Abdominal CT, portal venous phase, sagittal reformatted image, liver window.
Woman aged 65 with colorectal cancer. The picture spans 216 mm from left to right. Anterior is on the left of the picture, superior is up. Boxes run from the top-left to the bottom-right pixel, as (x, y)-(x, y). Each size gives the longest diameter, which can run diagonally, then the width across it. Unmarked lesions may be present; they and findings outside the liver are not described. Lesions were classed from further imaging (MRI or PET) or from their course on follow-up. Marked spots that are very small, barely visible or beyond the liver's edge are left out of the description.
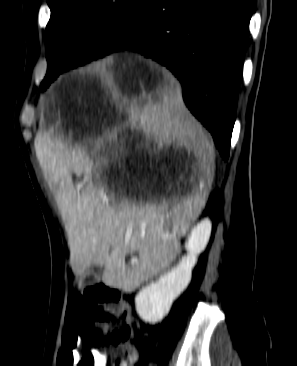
Findings: This plane shows two marked areas that are joined on neighboring planes. (1) Hypoattenuating lesion, 128 x 64 mm, in the right liver lobe, within (47, 72)-(195, 200). (2) Hypoattenuating mass lesion, 47 x 34 mm, in the right lobe, subcapsular, within (109, 52)-(168, 98). Part 1's attenuation is about 35 HU; the adjacent liver is about 95 HU.
Result of further work-up: The lesion proved malignant.